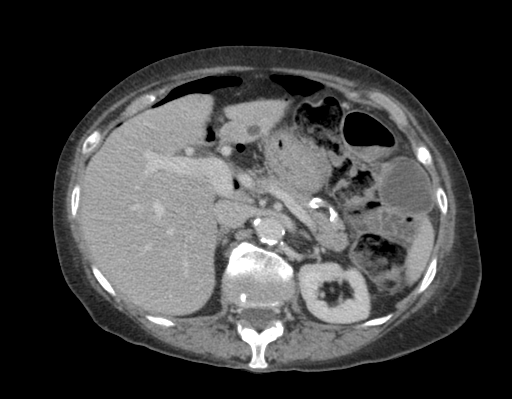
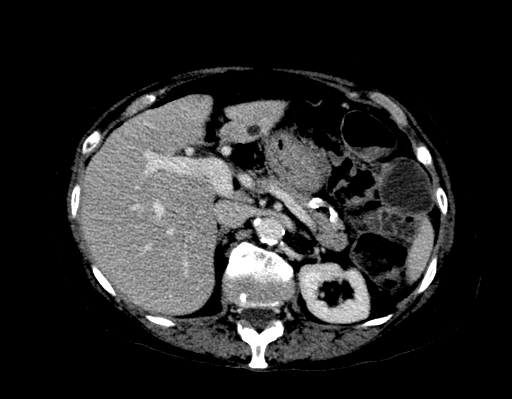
Abdominal CT with intravenous contrast, portal venous phase, transverse slice, shown in an abdominal window and a narrow liver window.
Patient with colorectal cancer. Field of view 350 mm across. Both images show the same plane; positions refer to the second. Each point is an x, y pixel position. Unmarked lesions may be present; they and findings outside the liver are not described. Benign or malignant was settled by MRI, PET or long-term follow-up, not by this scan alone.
- Findings: There is a hypoattenuating lesion in the left liver lobe, measuring about 1.0 x 0.8 cm.
- Position: (253, 131).
- Impression: Hypoattenuating lesion in the left liver lobe, up to 1.0 cm here.
- Outcome: It proved malignant.